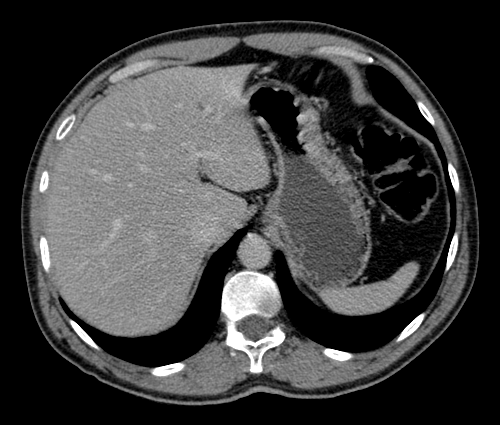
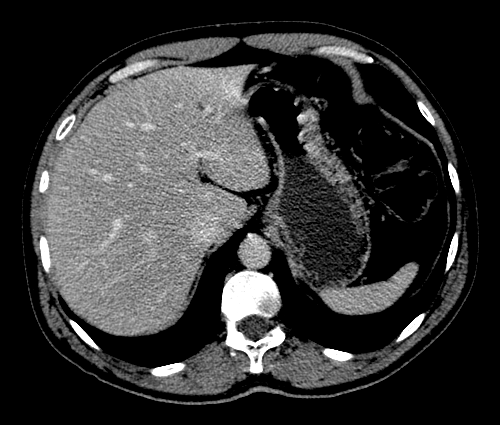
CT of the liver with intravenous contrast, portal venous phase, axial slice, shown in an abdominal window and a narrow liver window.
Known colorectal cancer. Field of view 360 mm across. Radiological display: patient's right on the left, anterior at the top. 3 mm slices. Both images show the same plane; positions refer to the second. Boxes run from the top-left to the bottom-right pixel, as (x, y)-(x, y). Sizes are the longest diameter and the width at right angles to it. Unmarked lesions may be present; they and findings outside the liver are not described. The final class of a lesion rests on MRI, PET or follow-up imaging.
Liver: Hypoattenuating focal lesion in the left hepatic lobe, about 7 mm. It is too small to characterize. Its bounding box is (197, 102)-(205, 111).
Conclusion: Hypoattenuating focal lesion in the left hepatic lobe, 7 mm on this slice.
Outcome: On further imaging or long-term follow-up, it proved benign.